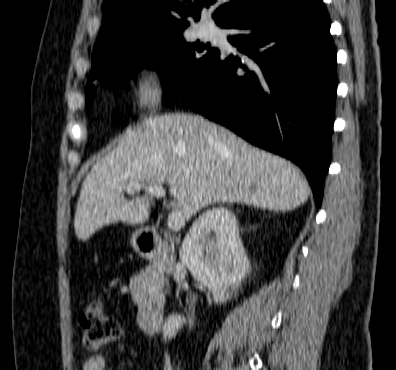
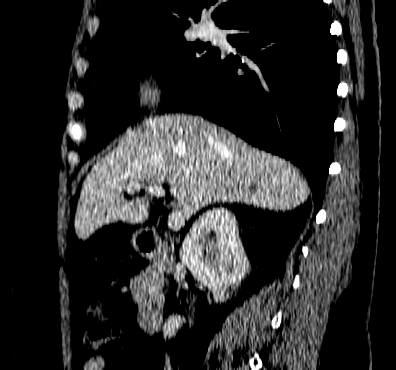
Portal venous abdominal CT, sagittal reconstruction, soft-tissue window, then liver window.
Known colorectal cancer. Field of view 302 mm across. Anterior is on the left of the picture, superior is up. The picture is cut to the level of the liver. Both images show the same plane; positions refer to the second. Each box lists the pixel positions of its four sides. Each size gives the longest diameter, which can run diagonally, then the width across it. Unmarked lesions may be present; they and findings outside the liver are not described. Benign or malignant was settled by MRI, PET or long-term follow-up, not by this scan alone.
{"findings": "This plane shows a hypoattenuating lesion of about 1.0 x 0.9 cm in the liver.", "position": "left=249, top=181, right=260, bottom=191.", "impression": "Hypoattenuating lesion in the liver, 1.0 cm on this plane.", "outcome": "Malignant lesion."}